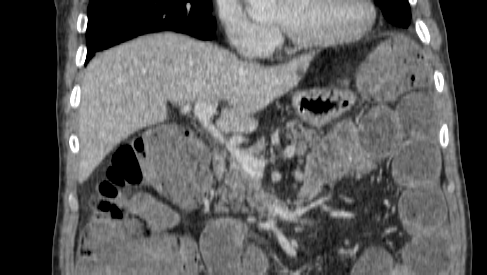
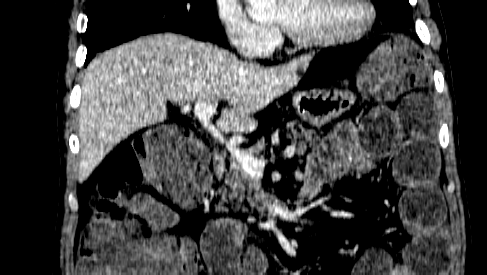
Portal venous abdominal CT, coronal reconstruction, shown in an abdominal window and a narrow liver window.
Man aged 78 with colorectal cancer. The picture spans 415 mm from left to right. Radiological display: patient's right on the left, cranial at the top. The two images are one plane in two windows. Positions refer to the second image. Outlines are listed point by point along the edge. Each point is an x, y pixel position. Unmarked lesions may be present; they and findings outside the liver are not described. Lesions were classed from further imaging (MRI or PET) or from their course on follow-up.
This plane shows a hypoattenuating lesion of about 10 x 7 mm in the left hepatic lobe, subcapsular. Its outline runs through 295,68 304,68 303,74 295,74. It proved to be benign.